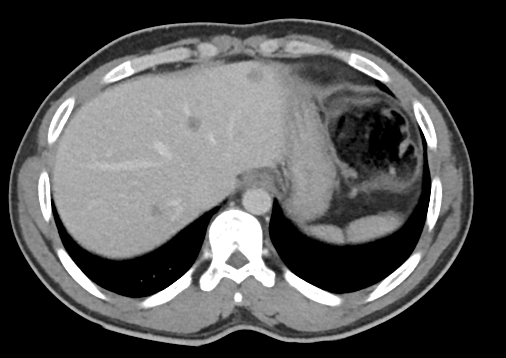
CT abdomen, portal venous phase, axial, coronal and sagittal views through a lesion, abdominal window (level 40, width 400 HU).
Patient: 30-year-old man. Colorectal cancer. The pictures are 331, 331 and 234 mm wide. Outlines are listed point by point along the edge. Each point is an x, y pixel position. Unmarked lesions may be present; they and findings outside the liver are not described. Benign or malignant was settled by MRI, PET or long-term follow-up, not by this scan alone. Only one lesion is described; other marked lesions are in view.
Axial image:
A rounded hypoattenuating lesion is seen in the left liver lobe; it measures about 12 by 10 mm on this slice. Its attenuation is about 75 HU; the background liver is about 110 HU. Its outline runs through 253,68 259,68 264,71 264,79 258,83 253,83 247,78 248,71.
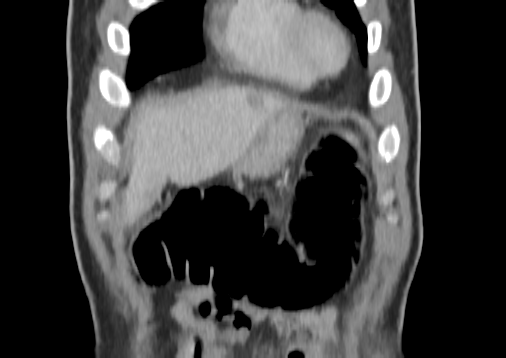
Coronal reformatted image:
13 by 11 mm. Its outline runs through 249,92 261,92 265,101 264,106 249,106 247,100.
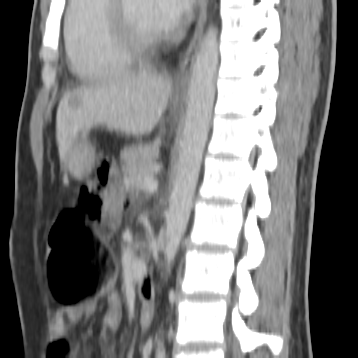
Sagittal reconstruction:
11 by 10 mm. Its edge follows 71,92 79,92 83,98 81,106 69,106 68,98.
IMPRESSION: The lesion has a longest axial diameter of 12 mm over all slices and a craniocaudal extent of 10 mm; its volume is about 0.76 mL.
Outcome: MRI, PET or follow-up imaging showed it to be benign.